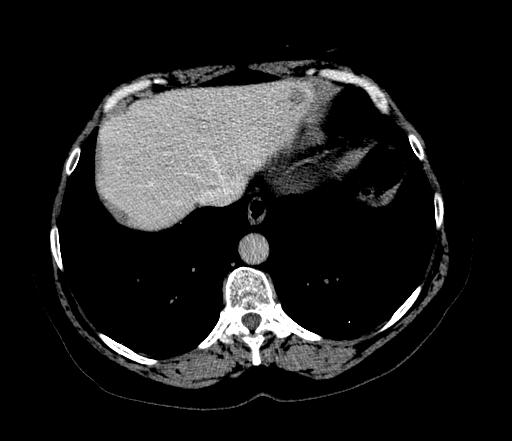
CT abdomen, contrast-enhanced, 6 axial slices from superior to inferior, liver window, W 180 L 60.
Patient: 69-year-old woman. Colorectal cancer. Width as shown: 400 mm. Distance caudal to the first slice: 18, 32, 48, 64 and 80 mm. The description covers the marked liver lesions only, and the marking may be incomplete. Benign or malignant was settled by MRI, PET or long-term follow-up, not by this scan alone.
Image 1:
A rounded mildly hypoattenuating lesion is seen in the left hepatic lobe; it measures about 16 by 15 mm on this slice. It has about 20 HU lower attenuation than the adjacent liver (60 versus 80 HU).
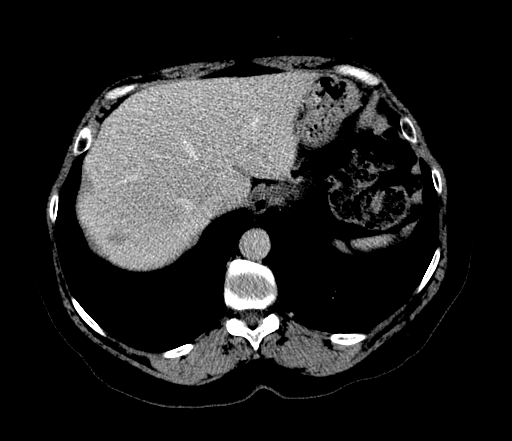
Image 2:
There is a hypoattenuating lesion in the right lobe, measuring about 18 by 10 mm. Its attenuation is about 65 HU; the background liver is about 85 HU.
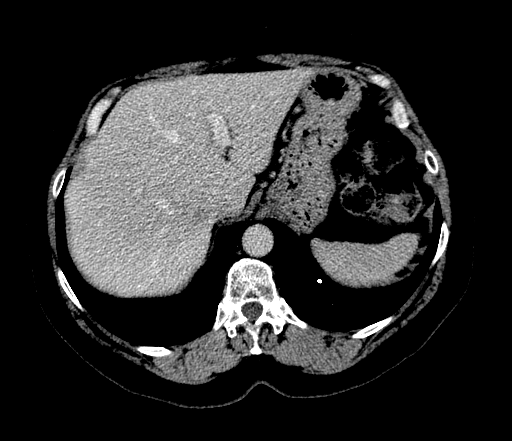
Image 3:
No liver lesion was outlined on this slice.
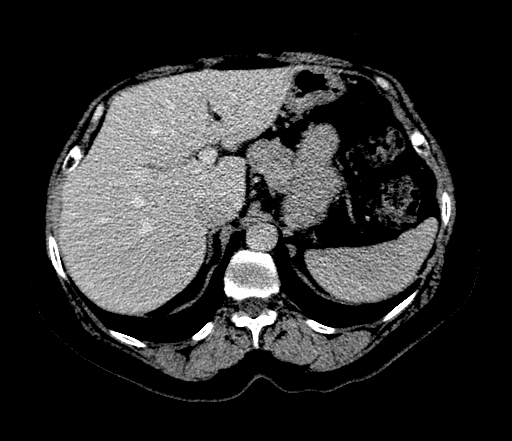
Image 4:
No focal lesion was marked in the liver shown.
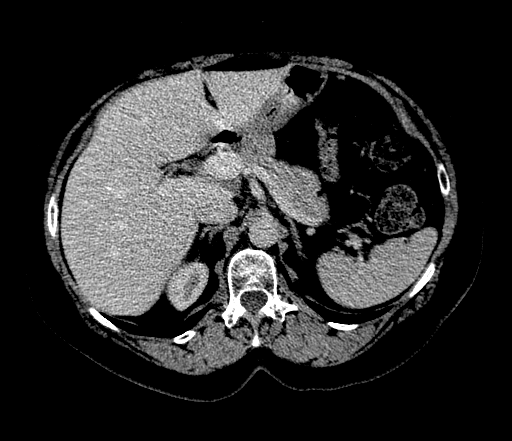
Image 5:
No liver lesion was outlined on this slice.
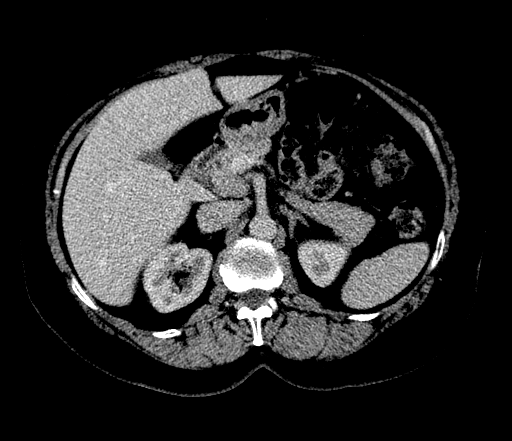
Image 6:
No focal lesion was marked in the liver shown.
Conclusion: The scan shows two marked liver lesions, one in each lobe. Over all its slices, the larger by volume spans 16 mm transverse, 17 mm anteroposterior and 12 mm craniocaudal, volume about 1.6 mL. Total marked lesion volume is about 2.6 mL.
Outcome: Both proved malignant.